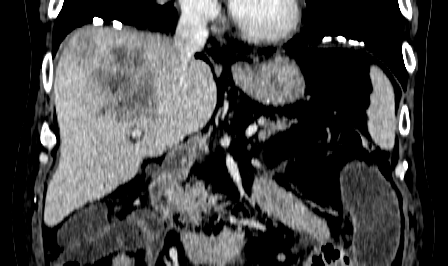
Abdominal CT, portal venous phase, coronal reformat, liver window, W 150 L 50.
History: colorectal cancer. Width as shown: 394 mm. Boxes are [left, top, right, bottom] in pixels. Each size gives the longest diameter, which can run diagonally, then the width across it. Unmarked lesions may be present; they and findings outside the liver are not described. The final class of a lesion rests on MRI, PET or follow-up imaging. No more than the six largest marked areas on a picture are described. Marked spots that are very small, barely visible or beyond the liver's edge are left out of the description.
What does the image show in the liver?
This plane shows two marked areas that are joined on neighboring planes. (1) Hypoattenuating mass lesion, 7.7 x 6.2 cm, in the right lobe, within [88, 39, 159, 122]. (2) 2.3 x 1.7 cm mildly hypoattenuating focal lesion in the right hepatic lobe, within [77, 34, 98, 58].
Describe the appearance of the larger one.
Part 1's attenuation is about 45 HU; the background liver is about 70 HU.
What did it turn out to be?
Malignant lesion.